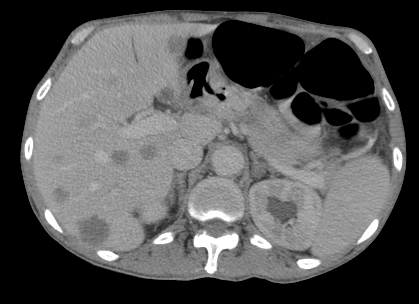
Liver CT with intravenous contrast, portal venous phase, transverse slice, soft-tissue window, W 400 L 50.
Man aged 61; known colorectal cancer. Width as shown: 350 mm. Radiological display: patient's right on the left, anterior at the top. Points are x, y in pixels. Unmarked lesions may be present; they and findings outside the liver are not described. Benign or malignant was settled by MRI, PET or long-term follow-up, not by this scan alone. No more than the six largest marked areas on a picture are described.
Description: Seven focal liver lesions are marked on this slice. (1) 2.7 x 2.5 cm rounded hypoattenuating lesion in the right lobe, at (93, 231). (2) Hypoattenuating lesion, 1.6 x 1.3 cm, about 40 HU, in the right hepatic lobe, at (122, 158). (3) Round hypoattenuating lesion, 1.4 x 1.3 cm, about 45 HU, in the right liver lobe, at (148, 152). (4) 1.4 x 1.2 cm hypoattenuating focal lesion in the left hepatic lobe, about 40 HU, at (174, 45). (5) Hypoattenuating lesion, 1.4 x 1.3 cm, about 55 HU, in the right liver lobe, at (61, 196). (6) 1.1 x 0.8 cm hypoattenuating lesion in the liver, about 20 HU, at (166, 93). Lesion 1 has about 55 HU lower attenuation than the background liver (30 versus 85 HU).
IMPRESSION: Seven liver lesions in both lobes, the largest 2.7 cm on this slice. All are hypoattenuating to the liver.
Result of further work-up: All of them proved malignant.